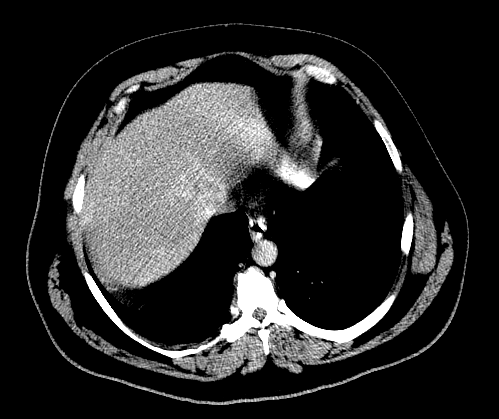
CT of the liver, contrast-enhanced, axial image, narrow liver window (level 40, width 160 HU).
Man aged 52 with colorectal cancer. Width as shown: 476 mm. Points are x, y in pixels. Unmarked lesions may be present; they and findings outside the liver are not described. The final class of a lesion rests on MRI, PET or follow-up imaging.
Liver: There is a hypoattenuating lesion in the liver, measuring about 10 by 6 mm. Position: (196, 189).
IMPRESSION: Hypoattenuating lesion in the liver, up to 10 mm here.
Result of further work-up: Benign lesion.